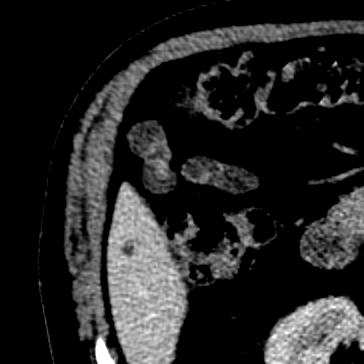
Portal venous CT of the liver, enlarged part of an axial slice, liver window.
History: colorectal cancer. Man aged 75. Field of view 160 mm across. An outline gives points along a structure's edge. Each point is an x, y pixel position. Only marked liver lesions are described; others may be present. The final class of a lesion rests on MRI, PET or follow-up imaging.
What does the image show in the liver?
There is a hypoattenuating focal lesion in the right liver lobe, measuring about 9 x 7 mm.
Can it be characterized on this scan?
It is too small to characterize.
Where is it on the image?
Its edge follows (128, 238) (133, 238) (135, 257) (124, 255) (120, 249).
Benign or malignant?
MRI, PET or follow-up imaging showed it to be benign.